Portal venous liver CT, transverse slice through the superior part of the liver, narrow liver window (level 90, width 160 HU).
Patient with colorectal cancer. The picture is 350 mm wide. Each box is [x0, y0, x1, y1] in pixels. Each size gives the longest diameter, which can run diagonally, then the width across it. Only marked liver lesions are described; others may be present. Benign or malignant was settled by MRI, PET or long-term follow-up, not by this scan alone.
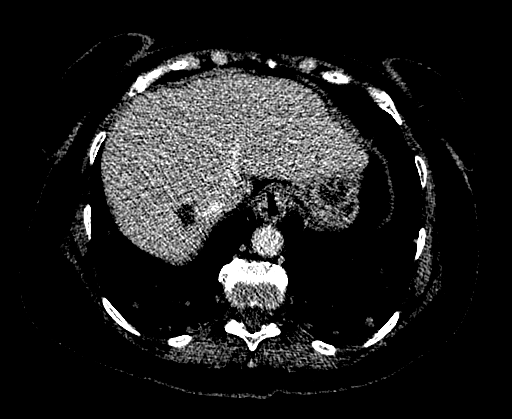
FINDINGS: Two focal liver lesions are marked on this slice. (1) Hypoattenuating focal lesion, 16 by 12 mm, in the right hepatic lobe, within [178, 204, 195, 226]. (2) Hypoattenuating lesion, 6 mm, in the left lobe, within [314, 154, 320, 162]. Lesion 2 is under 1 cm, too small to characterize on CT. Lesion 1 has about 80 HU lower attenuation than the background liver (15 versus 95 HU). It is well circumscribed.
IMPRESSION: Two liver lesions, one in each lobe, the larger 16 mm on this slice.
Result of further work-up: Both proved benign.